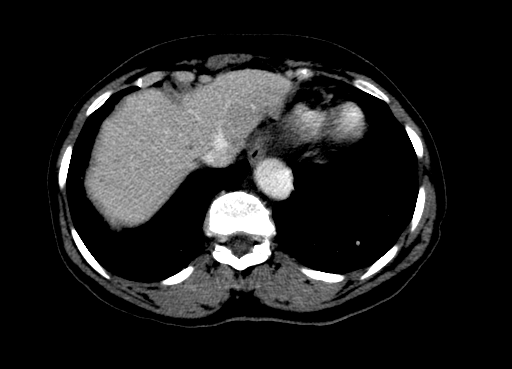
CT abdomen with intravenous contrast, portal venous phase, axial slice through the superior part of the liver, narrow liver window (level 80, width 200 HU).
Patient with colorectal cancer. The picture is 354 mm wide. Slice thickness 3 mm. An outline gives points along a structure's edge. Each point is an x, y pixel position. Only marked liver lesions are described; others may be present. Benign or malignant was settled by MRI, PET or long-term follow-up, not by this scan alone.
This slice shows a hypoattenuating focal lesion of about 6 x 4 mm in the liver, near the dome. Outline: 189,145 194,146 193,150 188,150 187,148. It was classed as benign on MRI, PET or follow-up.